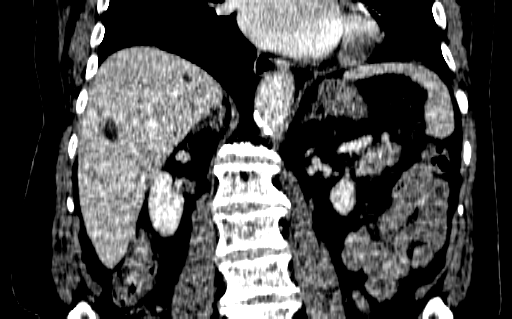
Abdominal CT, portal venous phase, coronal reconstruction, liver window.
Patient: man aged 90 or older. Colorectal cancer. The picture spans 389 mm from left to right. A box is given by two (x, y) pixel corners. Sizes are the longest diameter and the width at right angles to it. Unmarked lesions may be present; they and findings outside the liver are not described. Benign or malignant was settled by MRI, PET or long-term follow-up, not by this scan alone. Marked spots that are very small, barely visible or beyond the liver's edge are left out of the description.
Findings: This plane shows at least two marked liver lesions. (1) 17 by 11 mm markedly hypoattenuating lesion in the right lobe, with the plane passing through its posterior margin, within (103, 118)-(117, 139). (2) 9 by 7 mm hypoattenuating lesion in the right lobe, within (183, 74)-(192, 81). Lesion 2 is too small to characterize. Lesion 1's attenuation is about 15 HU; the background liver is about 95 HU. It is well defined.
Impression: Multiple liver lesions in the right lobe, up to 17 mm here.
Outcome: On further imaging or long-term follow-up, both proved benign.